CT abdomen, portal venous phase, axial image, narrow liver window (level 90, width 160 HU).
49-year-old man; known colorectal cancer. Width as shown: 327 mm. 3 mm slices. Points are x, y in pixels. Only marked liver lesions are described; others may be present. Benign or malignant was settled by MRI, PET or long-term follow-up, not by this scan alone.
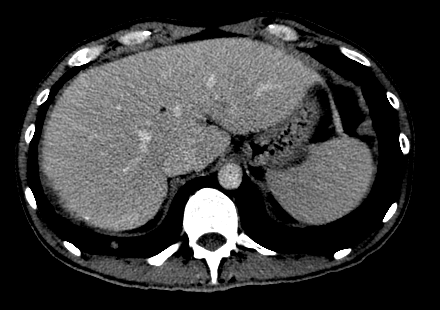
{"findings": "A hypoattenuating lesion is seen in the liver; it measures about 5 mm on this slice.", "appearance": "It is too small to characterize on this CT alone.", "position": "It lies at (162, 109).", "impression": "Hypoattenuating lesion of 5 mm in the liver.", "outcome": "MRI, PET or follow-up imaging showed it to be benign."}